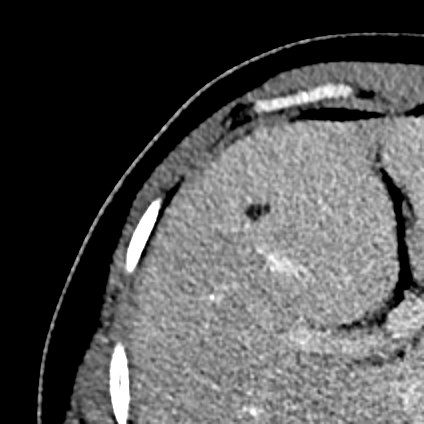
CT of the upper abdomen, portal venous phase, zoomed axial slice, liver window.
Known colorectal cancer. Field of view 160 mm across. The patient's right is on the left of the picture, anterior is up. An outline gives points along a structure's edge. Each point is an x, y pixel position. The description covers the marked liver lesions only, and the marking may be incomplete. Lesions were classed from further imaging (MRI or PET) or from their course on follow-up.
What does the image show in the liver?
Hypoattenuating focal lesion in the right hepatic lobe, about 1.1 x 0.5 cm.
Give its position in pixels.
Its outline runs through 262,204 269,204 273,211 267,215 260,213 253,219 244,213 248,206.
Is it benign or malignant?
Benign.